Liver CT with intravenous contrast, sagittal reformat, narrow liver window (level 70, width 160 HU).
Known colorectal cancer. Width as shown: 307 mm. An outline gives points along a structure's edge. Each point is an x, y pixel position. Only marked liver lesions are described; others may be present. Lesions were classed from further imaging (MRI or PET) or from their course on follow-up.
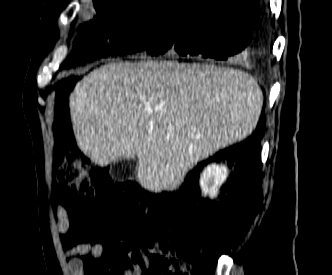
Description: No focal liver lesion is marked on this plane. The liver measures about 85 HU.